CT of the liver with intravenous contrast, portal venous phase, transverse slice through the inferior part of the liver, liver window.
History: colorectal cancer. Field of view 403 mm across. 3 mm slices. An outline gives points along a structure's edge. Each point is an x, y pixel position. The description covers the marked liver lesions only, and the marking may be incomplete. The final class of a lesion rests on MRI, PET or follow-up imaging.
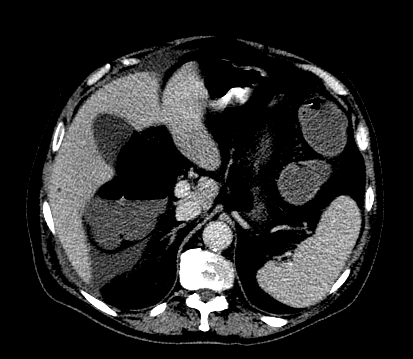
This slice shows a hypoattenuating lesion of about 6 mm in the right liver lobe, inferiorly. It is too small to characterize on this CT alone. Outline: 57,188 60,188 61,191 58,192 56,189. On further imaging or long-term follow-up, it proved benign.